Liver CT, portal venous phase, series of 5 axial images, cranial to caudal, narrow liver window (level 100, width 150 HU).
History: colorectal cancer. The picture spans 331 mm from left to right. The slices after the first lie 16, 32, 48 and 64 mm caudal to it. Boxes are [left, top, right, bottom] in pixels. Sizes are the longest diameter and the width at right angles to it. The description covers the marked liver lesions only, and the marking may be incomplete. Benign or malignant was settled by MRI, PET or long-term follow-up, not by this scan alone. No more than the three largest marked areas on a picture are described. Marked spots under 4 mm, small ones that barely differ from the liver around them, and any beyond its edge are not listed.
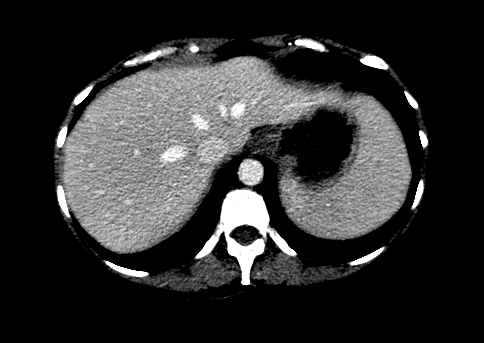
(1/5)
No focal lesion was marked in the liver shown. The liver measures about 115 HU.
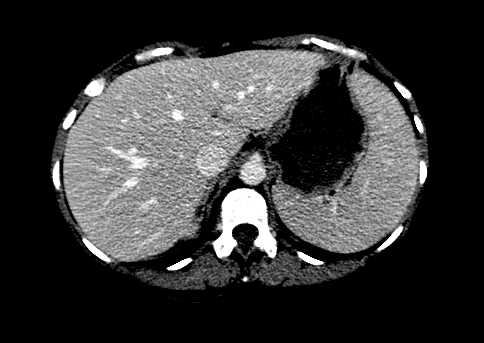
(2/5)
No focal lesion was marked in the liver shown. The liver measures about 115 HU.
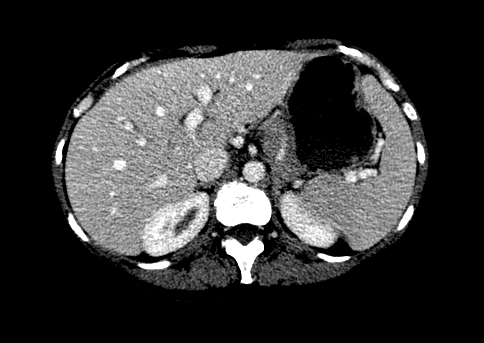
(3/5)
No liver lesion is outlined on this slice. The liver measures about 115 HU.
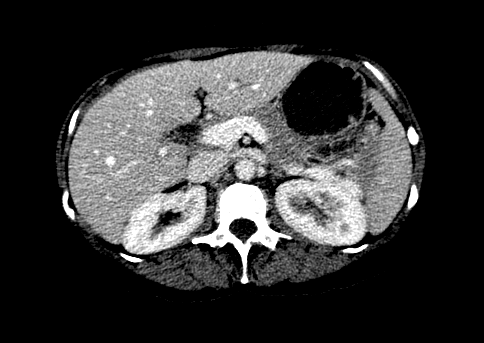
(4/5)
No liver lesion is outlined on this slice. The liver measures about 120 HU.
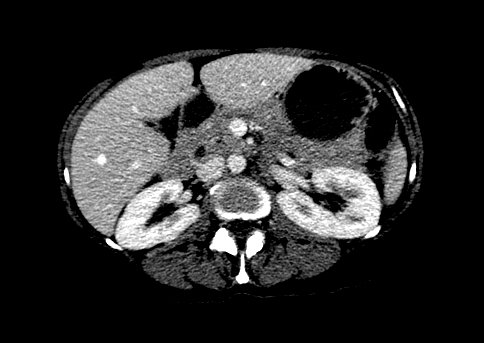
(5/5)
No liver lesion was outlined on this slice. Liver attenuation is about 120 HU.
Summary: No focal liver lesion is marked in this scan.